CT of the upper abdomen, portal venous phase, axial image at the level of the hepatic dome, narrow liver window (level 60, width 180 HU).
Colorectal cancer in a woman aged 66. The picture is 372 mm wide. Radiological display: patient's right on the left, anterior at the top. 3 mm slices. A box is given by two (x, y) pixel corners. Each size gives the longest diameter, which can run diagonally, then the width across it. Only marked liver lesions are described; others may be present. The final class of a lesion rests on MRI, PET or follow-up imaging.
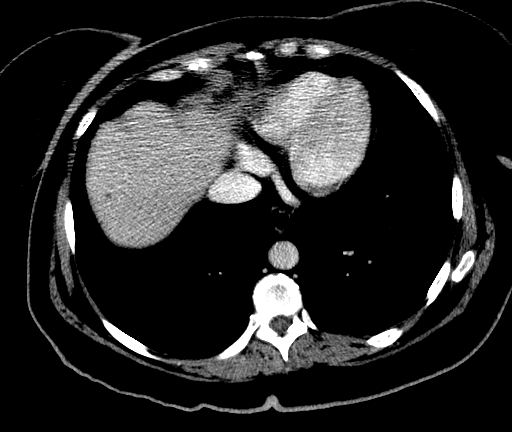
Liver: There is a hypoattenuating focal lesion in the right lobe, near the dome, measuring about 5 mm. It is too small to characterize on this CT alone. It lies within (104, 193)-(110, 198).
Summary: Hypoattenuating focal lesion in the right lobe, up to 5 mm here.
Outcome: On further imaging or long-term follow-up, it proved benign.